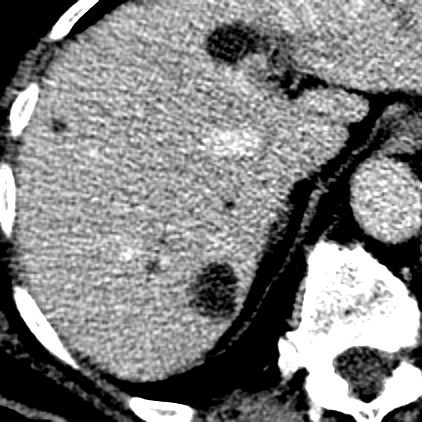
CT of the liver, portal venous phase, enlarged axial view, narrow liver window (level 70, width 150 HU).
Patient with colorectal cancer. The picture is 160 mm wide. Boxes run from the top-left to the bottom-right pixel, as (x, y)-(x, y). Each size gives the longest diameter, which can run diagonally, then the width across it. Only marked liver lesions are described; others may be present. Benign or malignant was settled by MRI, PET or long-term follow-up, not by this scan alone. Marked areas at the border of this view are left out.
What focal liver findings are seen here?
At least four marked liver lesions are seen on this slice.
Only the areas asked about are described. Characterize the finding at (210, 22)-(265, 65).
Ovoid markedly hypoattenuating lesion in the liver, about 22 x 15 mm. It has about 85 HU lower attenuation than the background liver (5 versus 90 HU). It is well circumscribed. It was classed as benign.
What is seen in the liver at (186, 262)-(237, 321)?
Markedly hypoattenuating focal lesion in the right lobe, posteriorly, about 23 x 19 mm. Its attenuation is about 15 HU; the background liver is about 90 HU. It is well defined. It proved benign.
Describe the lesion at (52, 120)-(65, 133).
Hypoattenuating lesion in the right hepatic lobe, about 6 mm. It is too small to characterize on this CT alone. On further imaging or long-term follow-up, it proved benign.